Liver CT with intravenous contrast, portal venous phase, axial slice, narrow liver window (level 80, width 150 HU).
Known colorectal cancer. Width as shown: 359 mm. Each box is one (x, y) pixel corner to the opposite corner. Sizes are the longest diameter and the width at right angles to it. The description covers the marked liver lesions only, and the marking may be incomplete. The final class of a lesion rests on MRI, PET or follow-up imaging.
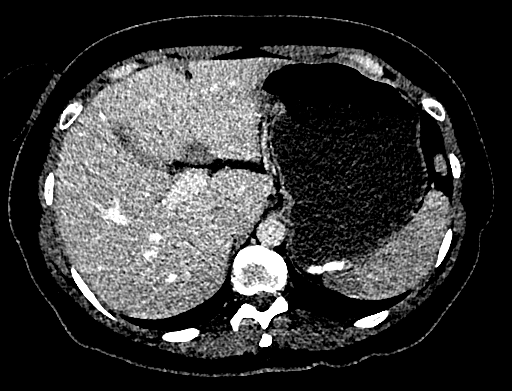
An ovoid hypoattenuating lesion is seen in the liver; it measures about 1.4 x 1.1 cm on this slice. It has about 25 HU lower attenuation than the background liver (75 versus 100 HU). It lies within (170, 59) to (187, 75). It was classed as benign.